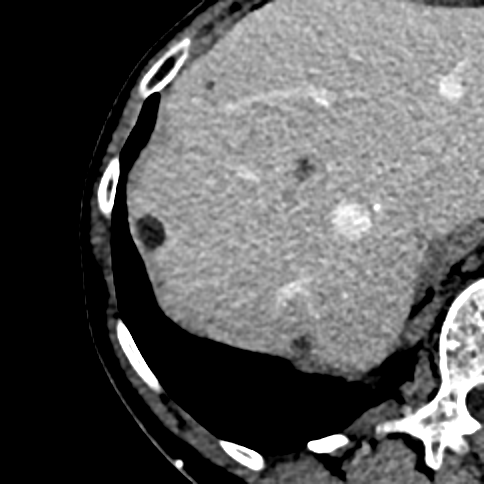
CT of the upper abdomen with intravenous contrast, portal venous phase, enlarged axial view, liver window.
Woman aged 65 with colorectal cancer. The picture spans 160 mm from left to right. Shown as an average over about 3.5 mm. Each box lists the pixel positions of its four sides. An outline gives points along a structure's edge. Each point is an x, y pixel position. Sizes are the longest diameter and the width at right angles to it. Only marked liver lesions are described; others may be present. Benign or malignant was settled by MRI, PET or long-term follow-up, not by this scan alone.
Four focal liver lesions are marked on this slice. (1) Markedly hypoattenuating lesion, 12 x 10 mm, in the right lobe, subcapsular, outline (140, 216) (155, 216) (161, 222) (167, 234) (167, 241) (161, 247) (148, 249) (138, 243) (136, 222). (2) 8 mm hypoattenuating lesion in the right liver lobe, posteriorly, outline (298, 336) (309, 336) (315, 342) (307, 359) (294, 351) (294, 340). (3) Hypoattenuating focal lesion, 8 x 6 mm, in the right hepatic lobe, with the slice passing through its inferior margin, outline (300, 158) (309, 158) (313, 164) (313, 173) (303, 179) (298, 177) (296, 171). (4) 6 mm hypoattenuating lesion in the right lobe, anteriorly, with the slice passing through its inferior margin, within left=202, top=78, right=217, bottom=91. Lesions 2 and 3 are too small to characterize. Lesion 1 has about 95 HU lower attenuation than the background liver (5 versus 100 HU). It is well circumscribed. On further imaging or long-term follow-up, all of them proved benign.